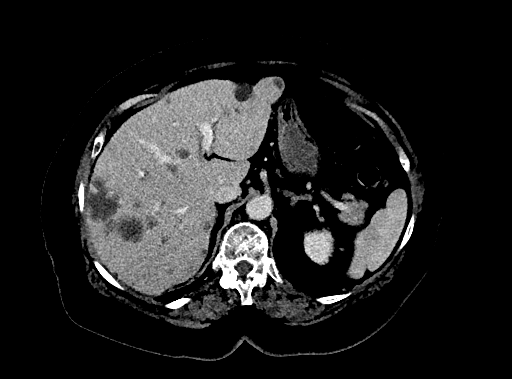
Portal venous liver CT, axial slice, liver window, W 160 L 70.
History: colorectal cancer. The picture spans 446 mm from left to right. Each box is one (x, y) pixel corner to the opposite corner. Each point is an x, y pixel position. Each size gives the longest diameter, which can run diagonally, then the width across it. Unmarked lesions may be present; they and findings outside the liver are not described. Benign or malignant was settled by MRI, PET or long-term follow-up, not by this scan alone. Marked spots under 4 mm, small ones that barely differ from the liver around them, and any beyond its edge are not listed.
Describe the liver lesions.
This slice shows at least ten marked liver lesions.
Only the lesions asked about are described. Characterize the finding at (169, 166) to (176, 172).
Hypoattenuating lesion in the liver, about 8 x 5 mm. This is a slice through the superior margin of the lesion. It proved to be benign.
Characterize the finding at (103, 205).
Irregular heterogeneous mass lesion in the right liver lobe, about 67 x 34 mm. Its attenuation varies from about 25 to 50 HU, relative to about 80 HU in the background liver. It proved malignant.
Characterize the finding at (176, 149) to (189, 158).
Ovoid hypoattenuating focal lesion in the liver, about 12 x 9 mm. It has about 45 HU lower attenuation than the background liver (40 versus 85 HU). It proved malignant.